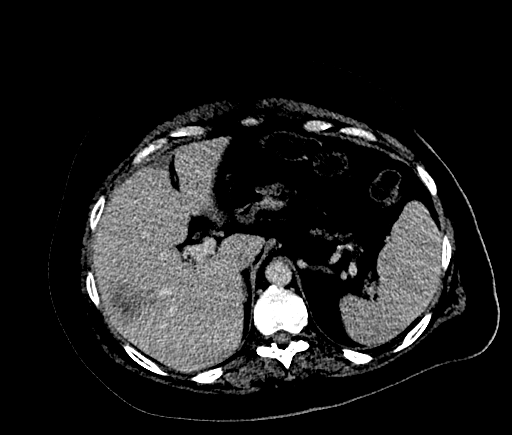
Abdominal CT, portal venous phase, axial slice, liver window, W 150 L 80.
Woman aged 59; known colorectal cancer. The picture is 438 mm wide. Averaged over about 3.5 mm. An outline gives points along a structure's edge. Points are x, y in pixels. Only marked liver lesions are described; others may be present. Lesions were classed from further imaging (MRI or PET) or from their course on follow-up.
This slice shows two marked liver lesions. (1) Hypoattenuating lesion, 24 x 14 mm, in the right hepatic lobe, with the slice passing through its inferior margin, outline 118,294 125,297 125,300 131,303 134,300 134,298 136,298 135,300 138,306 138,312 133,314 123,313 114,300. (2) 22 x 12 mm hypoattenuating focal lesion in the liver, about 50 HU, outline 169,152 171,153 172,152 172,156 167,168 155,168 151,166 151,164 157,157. Lesion 1's attenuation is about 55 HU; the background liver is about 80 HU. Malignant: lesion 2. Benign: lesion 1. MRI, PET or follow-up imaging settled this, not this scan alone.